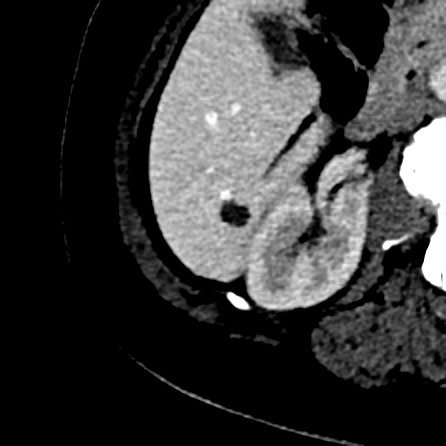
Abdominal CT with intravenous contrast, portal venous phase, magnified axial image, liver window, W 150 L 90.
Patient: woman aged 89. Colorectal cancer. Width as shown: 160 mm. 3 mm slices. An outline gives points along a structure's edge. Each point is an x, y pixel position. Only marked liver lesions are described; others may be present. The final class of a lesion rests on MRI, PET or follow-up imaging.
Description: A hypoattenuating lesion is seen in the right liver lobe; it measures about 12 by 9 mm on this slice. It has about 90 HU lower attenuation than the background liver (25 versus 115 HU). It is well circumscribed. Its edge follows (228, 200) (245, 204) (249, 208) (249, 219) (245, 225) (230, 225) (222, 221) (220, 208).
Summary: Hypoattenuating lesion in the right liver lobe, up to 12 mm here.
Final classification: Benign.